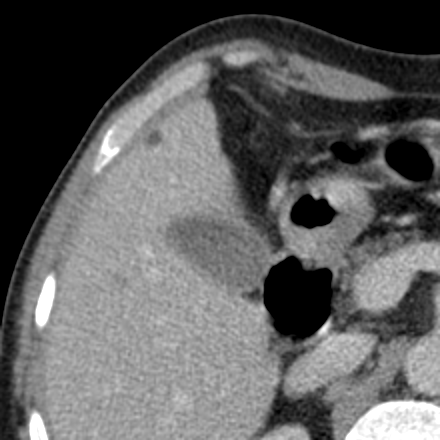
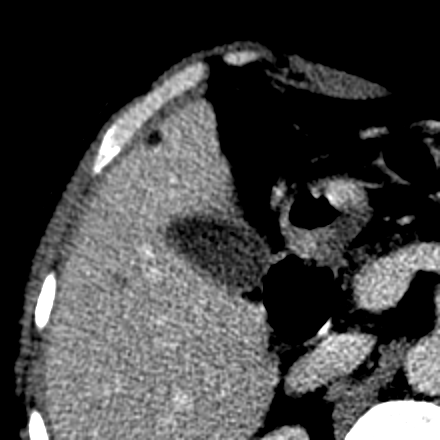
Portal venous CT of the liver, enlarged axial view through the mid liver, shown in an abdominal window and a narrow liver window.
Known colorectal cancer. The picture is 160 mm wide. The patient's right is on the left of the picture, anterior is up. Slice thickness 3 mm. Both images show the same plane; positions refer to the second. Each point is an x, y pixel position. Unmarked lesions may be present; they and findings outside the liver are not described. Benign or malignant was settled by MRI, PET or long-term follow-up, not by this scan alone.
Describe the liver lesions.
This slice shows a hypoattenuating lesion of about 8 mm in the right liver lobe, anteriorly.
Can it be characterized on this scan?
It is under 1 cm, too small to characterize on CT.
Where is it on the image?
Location on the image: (154, 138).
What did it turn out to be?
MRI, PET or follow-up imaging showed it to be benign.